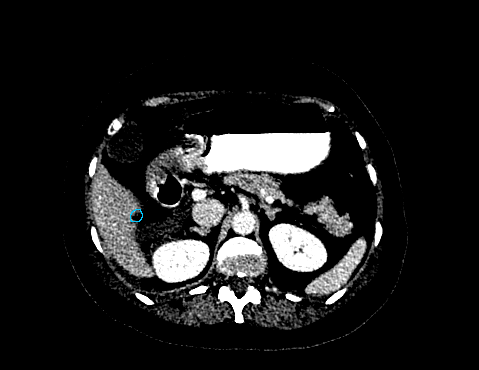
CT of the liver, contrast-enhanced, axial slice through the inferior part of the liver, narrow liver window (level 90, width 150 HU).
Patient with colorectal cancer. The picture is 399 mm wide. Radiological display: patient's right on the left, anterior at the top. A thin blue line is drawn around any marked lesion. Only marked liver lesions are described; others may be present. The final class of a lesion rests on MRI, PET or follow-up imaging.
There is a hypoattenuating lesion in the right hepatic lobe, inferiorly, subcapsular, measuring about 8 x 6 mm. On further imaging or long-term follow-up, it proved benign.